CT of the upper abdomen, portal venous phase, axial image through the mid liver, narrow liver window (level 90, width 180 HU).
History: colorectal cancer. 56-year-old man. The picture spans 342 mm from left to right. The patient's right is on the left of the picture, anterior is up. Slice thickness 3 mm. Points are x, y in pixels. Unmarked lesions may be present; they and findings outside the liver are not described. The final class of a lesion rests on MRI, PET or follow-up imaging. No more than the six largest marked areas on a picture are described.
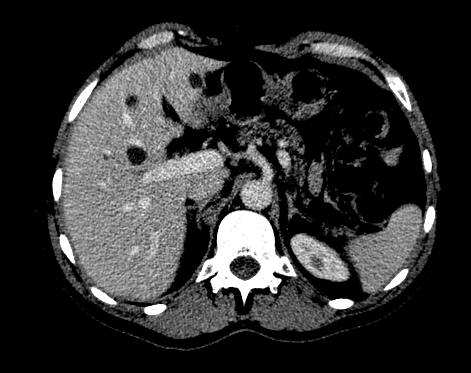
This slice shows four marked liver lesions. (1) 15 x 13 mm rounded markedly hypoattenuating focal lesion in the right lobe, at (137, 156). (2) 8 mm hypoattenuating lesion in the right liver lobe, anteriorly, at (132, 101). (3) 8 mm hypoattenuating lesion in the liver, at (195, 80). (4) 7 x 5 mm hypoattenuating lesion in the right lobe, at (104, 155). Lesions 3 and 4 are too small to characterize. Lesion 1 has about 90 HU lower attenuation than the background liver (5 versus 95 HU). Its margin is well defined. All of them were classed as benign.